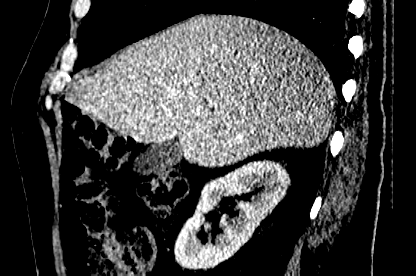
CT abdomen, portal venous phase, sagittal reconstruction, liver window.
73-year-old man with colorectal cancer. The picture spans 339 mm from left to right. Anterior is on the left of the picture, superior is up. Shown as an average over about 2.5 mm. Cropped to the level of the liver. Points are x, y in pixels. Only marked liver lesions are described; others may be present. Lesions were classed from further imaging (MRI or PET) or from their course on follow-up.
Description: No liver lesion was outlined on this plane.